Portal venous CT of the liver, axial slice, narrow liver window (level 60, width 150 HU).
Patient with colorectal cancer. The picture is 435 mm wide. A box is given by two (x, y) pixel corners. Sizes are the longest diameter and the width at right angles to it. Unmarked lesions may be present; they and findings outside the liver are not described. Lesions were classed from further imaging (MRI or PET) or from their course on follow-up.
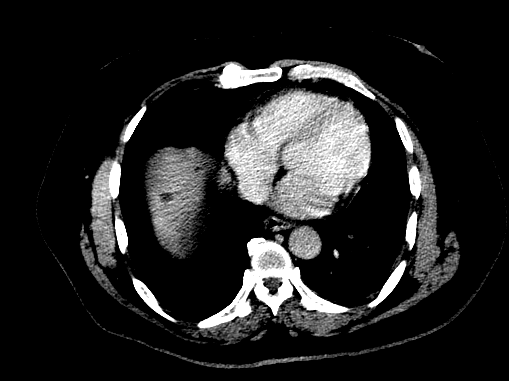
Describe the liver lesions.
This slice shows an oval hypoattenuating focal lesion of about 14 by 10 mm in the right lobe, near the hepatic dome.
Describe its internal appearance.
Its attenuation is about 20 HU; the adjacent liver is about 65 HU.
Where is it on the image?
It lies within (157, 192)-(173, 203).
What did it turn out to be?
It was classed as benign on MRI, PET or follow-up.